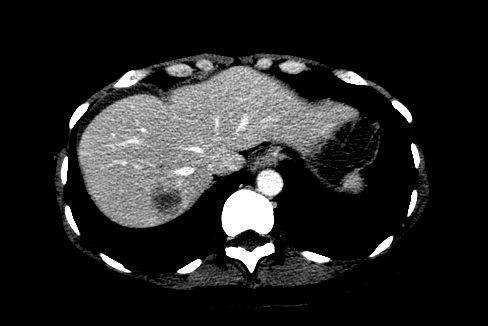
CT abdomen with intravenous contrast, portal venous phase, axial slice through the superior part of the liver, narrow liver window (level 90, width 150 HU).
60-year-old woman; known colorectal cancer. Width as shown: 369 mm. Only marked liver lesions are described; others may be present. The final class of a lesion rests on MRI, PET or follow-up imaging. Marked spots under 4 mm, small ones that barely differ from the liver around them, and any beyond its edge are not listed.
- Findings: This slice shows a hypoattenuating lesion of about 24 x 20 mm in the right liver lobe.
- Appearance: It measures about 55 HU relative to about 100 HU in the background liver.
- Impression: Hypoattenuating lesion in the right liver lobe, 24 mm on this slice.
- Outcome: Malignant lesion.